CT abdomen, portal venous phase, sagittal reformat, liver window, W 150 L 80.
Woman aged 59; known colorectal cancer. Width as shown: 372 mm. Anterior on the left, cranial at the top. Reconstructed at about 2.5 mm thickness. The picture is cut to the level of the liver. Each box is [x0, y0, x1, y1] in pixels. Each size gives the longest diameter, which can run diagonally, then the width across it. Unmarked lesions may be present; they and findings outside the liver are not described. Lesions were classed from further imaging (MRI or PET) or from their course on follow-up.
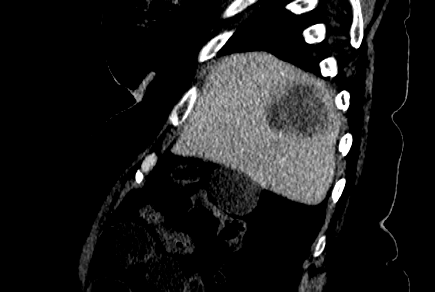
{"findings": "This plane shows a hypoattenuating lesion of about 5.5 x 5.0 cm in the right lobe.", "appearance": "It measures about 50 HU relative to about 85 HU in the background liver.", "position": "[267, 81, 328, 136].", "impression": "Hypoattenuating lesion in the right lobe, up to 5.5 cm here.", "outcome": "On further imaging or long-term follow-up, it proved benign."}